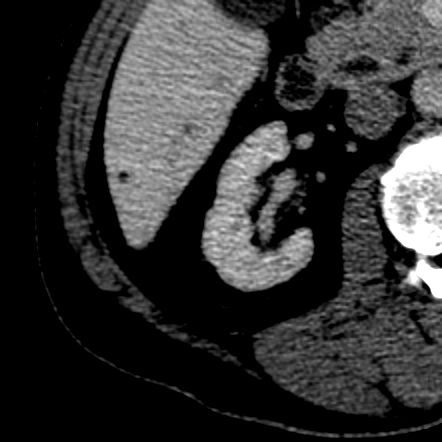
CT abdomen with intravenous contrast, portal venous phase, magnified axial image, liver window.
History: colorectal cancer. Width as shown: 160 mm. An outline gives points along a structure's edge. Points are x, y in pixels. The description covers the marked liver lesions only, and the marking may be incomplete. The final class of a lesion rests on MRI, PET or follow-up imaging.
Findings: There is a hypoattenuating focal lesion in the right lobe, in its inferior part, measuring about 6 x 4 mm. It is under 1 cm, too small to characterize on CT. Outline: 118,172 129,172 133,174 133,179 120,183 116,179.
Summary: Hypoattenuating focal lesion of 6 mm in the right lobe.
Outcome: MRI, PET or follow-up imaging showed it to be benign.